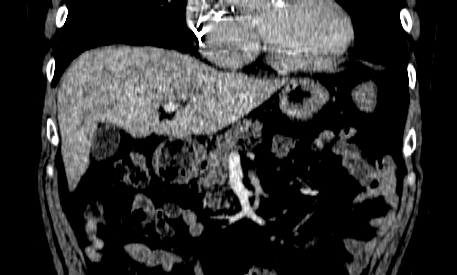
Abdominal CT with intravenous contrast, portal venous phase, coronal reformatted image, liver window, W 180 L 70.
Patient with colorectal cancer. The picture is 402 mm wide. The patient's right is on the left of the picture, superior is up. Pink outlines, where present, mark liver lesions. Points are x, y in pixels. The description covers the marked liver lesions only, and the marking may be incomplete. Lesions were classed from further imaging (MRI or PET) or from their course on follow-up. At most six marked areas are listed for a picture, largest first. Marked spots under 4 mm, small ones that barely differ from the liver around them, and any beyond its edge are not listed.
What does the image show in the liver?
No liver lesion is outlined on this plane. Liver attenuation is about 85 HU.